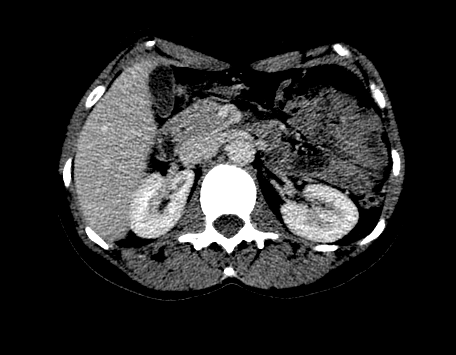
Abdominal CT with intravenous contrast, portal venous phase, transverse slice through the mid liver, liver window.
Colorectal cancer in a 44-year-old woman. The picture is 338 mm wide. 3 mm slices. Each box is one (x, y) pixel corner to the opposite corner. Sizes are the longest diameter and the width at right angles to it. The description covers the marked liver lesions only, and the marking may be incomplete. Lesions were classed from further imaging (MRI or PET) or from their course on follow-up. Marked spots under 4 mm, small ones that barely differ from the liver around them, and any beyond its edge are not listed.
Findings: No focal liver lesion is marked on this slice. Liver attenuation is about 95 HU.